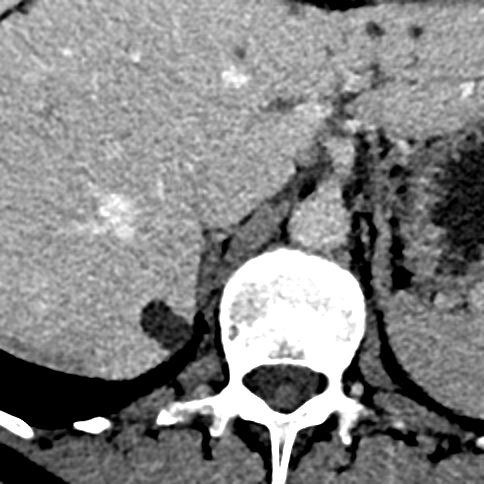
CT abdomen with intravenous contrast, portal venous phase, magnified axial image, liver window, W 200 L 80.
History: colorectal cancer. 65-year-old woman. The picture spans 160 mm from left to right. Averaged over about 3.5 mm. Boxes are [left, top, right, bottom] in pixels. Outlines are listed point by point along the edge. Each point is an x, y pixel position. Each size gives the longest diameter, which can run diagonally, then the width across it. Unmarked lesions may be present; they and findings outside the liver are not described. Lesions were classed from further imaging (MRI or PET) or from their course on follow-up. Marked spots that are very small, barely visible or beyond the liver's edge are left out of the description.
FINDINGS: This slice shows at least three marked liver lesions. (1) 18 by 14 mm oval markedly hypoattenuating focal lesion in the liver, subcapsular, outline 156,300 171,304 189,318 189,333 183,345 162,347 146,337 142,329 142,312 146,304. (2) Hypoattenuating lesion, 6 mm, in the left liver lobe, within [408, 24, 423, 39]. (3) Hypoattenuating lesion, 6 mm, in the left liver lobe, within [368, 24, 383, 37]. Lesions 2 and 3 are too small to characterize on this CT alone. Lesion 1 has about 95 HU lower attenuation than the background liver (10 versus 105 HU). Its margin is well defined.
Impression: Multiple liver lesions, up to 18 mm here. All are hypoattenuating to the liver.
Final class: All of them were benign.